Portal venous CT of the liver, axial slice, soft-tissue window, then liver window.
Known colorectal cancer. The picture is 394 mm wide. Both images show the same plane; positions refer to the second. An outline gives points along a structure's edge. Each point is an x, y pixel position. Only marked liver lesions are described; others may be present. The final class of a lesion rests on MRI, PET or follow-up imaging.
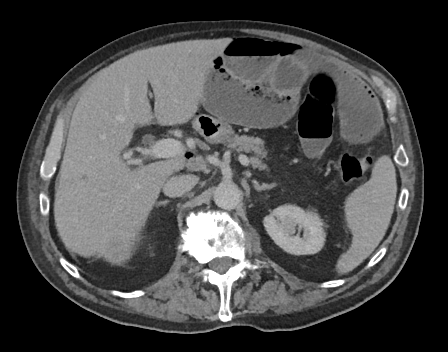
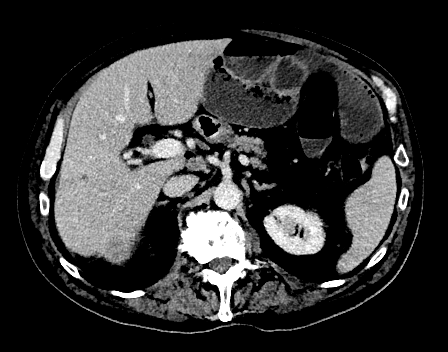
FINDINGS: Round mildly hypoattenuating focal lesion in the right liver lobe, posteriorly, about 21 x 18 mm. This is a slice through the inferior margin of the lesion. Its attenuation is about 55 HU; the background liver is about 70 HU. Its edge follows 111,240 119,240 125,243 126,250 124,256 114,259 105,254 103,250 105,244.
Impression: Round mildly hypoattenuating focal lesion of 21 mm in the right liver lobe.
Final classification: Malignant.